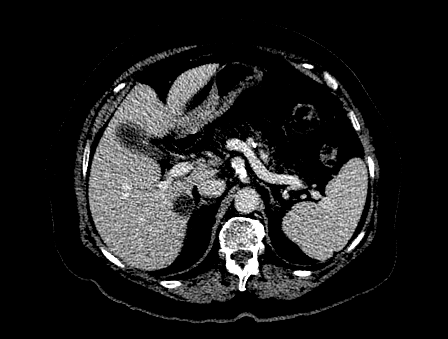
CT of the upper abdomen, portal venous phase, transverse slice, liver window.
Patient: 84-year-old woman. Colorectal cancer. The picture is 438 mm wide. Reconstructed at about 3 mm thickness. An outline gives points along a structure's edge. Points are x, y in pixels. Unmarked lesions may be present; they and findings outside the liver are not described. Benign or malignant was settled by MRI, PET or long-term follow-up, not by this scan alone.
This slice shows a markedly hypoattenuating lesion of about 21 by 18 mm in the right liver lobe. Its attenuation is about 0 HU; the background liver is about 85 HU. Its edge follows 179,194 187,195 193,202 188,212 186,213 178,214 173,210 173,205. MRI, PET or follow-up imaging showed it to be benign.